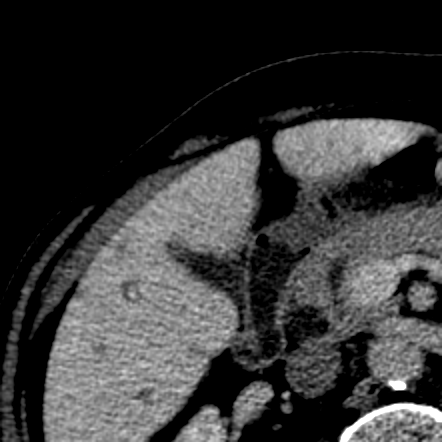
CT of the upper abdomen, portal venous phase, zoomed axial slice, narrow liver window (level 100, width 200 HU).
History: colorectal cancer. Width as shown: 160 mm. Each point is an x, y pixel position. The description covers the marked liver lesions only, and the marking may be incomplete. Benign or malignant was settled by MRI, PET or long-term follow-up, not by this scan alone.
There is a hypoattenuating lesion in the right lobe, inferiorly, anteriorly, measuring about 0.6 x 0.4 cm. It is too small to characterize on this CT alone. It lies at (122, 250). MRI, PET or follow-up imaging showed it to be benign.